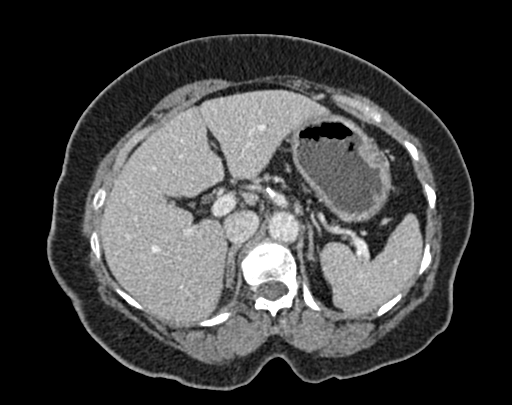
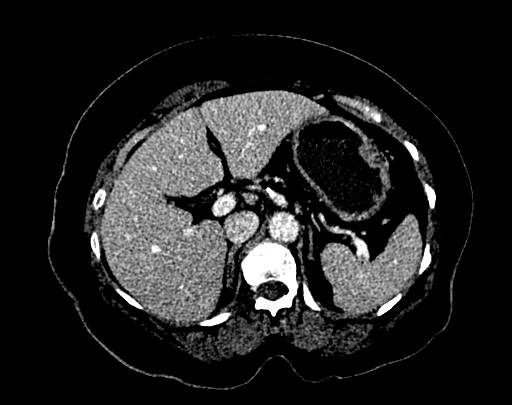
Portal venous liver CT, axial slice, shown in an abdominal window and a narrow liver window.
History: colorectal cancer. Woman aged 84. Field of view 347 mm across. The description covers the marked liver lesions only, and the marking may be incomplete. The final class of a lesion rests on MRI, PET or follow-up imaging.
No liver lesion was outlined on this slice.